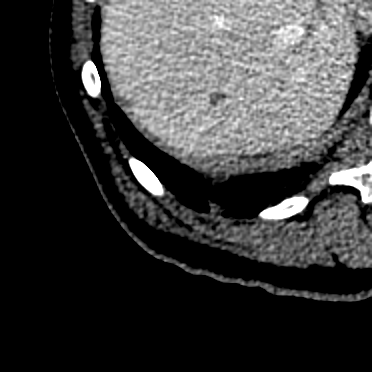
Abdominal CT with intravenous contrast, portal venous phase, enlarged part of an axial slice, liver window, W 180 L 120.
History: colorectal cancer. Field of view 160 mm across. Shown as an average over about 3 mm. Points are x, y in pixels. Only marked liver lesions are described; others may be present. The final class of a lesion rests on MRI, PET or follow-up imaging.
Description: Hypoattenuating lesion in the right hepatic lobe, about 0.8 x 0.6 cm. It is too small to characterize. Location on the image: (214, 99).
Conclusion: Hypoattenuating lesion in the right hepatic lobe, 0.8 cm on this slice.
Outcome: It was classed as benign on MRI, PET or follow-up.